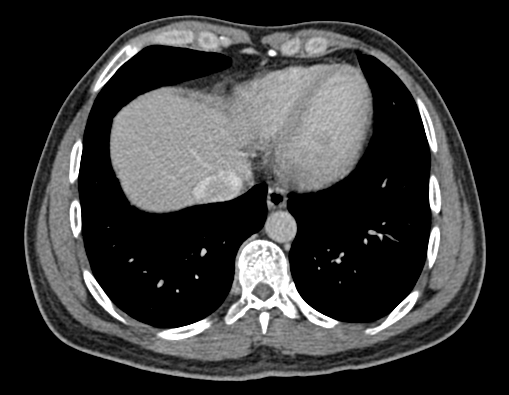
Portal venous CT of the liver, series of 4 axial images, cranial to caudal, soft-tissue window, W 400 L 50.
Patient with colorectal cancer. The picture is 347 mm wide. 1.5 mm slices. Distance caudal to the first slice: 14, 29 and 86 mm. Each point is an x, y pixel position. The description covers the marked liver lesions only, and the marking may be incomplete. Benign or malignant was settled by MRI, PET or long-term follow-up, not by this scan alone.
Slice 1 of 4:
No focal liver lesion is marked on this slice.
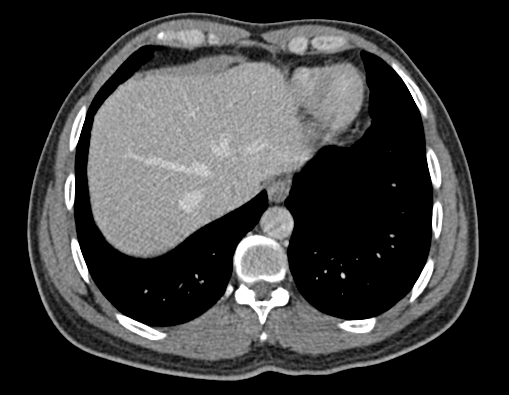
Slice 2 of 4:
No focal liver lesion is marked on this slice.
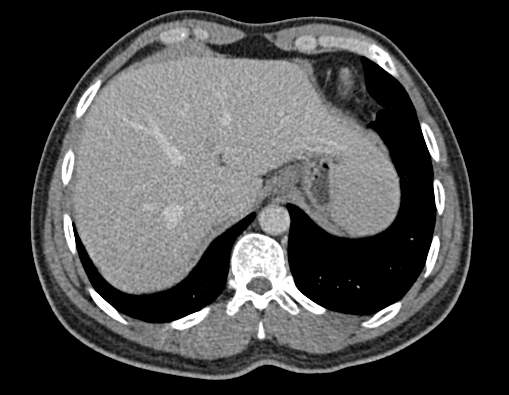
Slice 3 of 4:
No liver lesion is outlined on this slice.
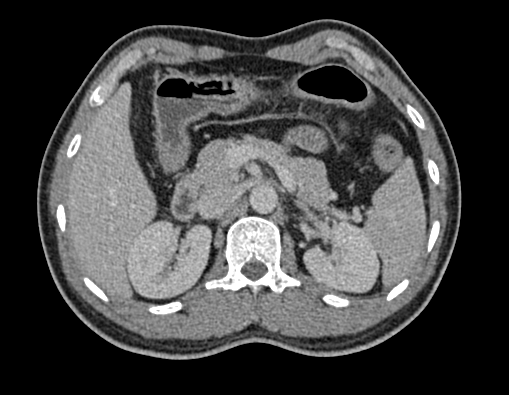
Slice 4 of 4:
No liver lesion was outlined on this slice.
Summary: No liver lesion was marked on any slice.